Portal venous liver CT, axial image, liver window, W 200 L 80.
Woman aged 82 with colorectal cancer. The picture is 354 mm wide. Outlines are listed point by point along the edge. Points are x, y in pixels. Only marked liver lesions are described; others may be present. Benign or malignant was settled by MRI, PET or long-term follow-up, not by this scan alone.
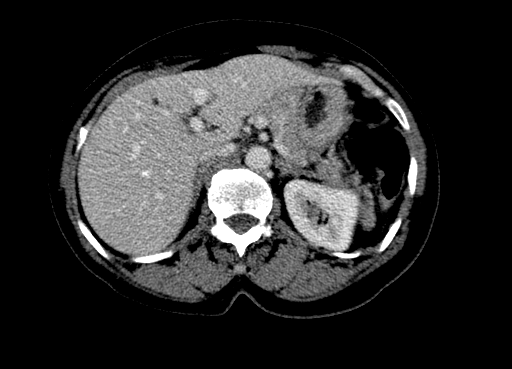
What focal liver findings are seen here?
Hypoattenuating lesion in the liver, about 6 mm.
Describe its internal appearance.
It is under 1 cm, too small to characterize on CT.
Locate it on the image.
Outline: 153,98 157,98 159,100 158,105 153,105.
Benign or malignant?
On further imaging or long-term follow-up, it proved benign.